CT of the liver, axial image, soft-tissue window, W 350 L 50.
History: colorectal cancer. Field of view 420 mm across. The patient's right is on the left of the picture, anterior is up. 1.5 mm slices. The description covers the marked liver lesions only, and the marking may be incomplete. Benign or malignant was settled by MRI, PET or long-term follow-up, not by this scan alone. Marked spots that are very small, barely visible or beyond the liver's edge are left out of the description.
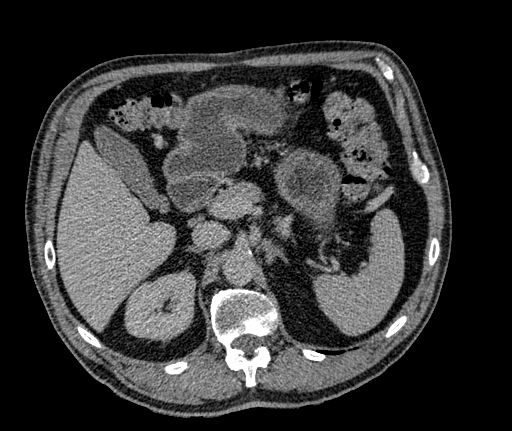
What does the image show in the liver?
No liver lesion was outlined on this slice.